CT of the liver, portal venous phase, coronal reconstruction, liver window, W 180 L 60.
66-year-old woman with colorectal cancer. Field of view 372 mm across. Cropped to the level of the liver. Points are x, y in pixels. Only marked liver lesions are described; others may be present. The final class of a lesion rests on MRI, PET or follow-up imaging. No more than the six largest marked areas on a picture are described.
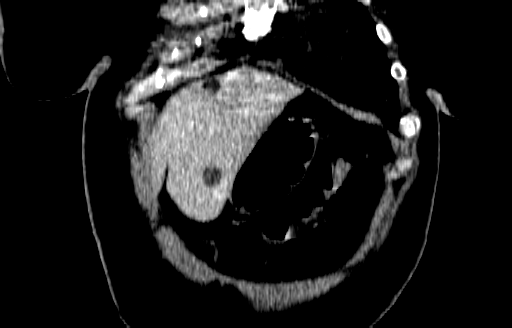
This plane shows two marked liver lesions. (1) Markedly hypoattenuating lesion, 1.7 x 1.4 cm, in the left liver lobe, at (210, 176). (2) 1.3 x 1.1 cm markedly hypoattenuating lesion in the left lobe, at (212, 86). Lesion 1's attenuation is about 20 HU; the background liver is about 90 HU. It is well defined. Both were classed as benign.